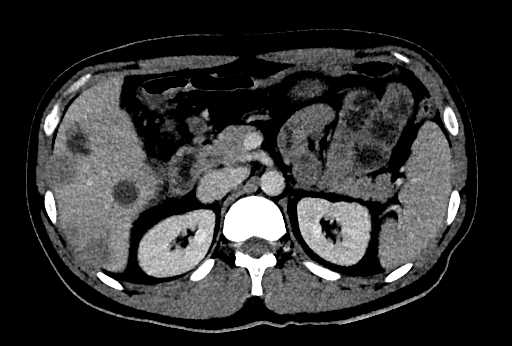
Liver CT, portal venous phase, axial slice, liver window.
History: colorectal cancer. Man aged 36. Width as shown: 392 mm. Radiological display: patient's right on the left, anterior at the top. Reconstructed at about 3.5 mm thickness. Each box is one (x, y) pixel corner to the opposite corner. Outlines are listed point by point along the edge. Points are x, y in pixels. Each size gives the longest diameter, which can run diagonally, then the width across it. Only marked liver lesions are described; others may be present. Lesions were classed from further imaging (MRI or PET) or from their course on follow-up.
FINDINGS: Three marked areas are seen in the liver on this slice. Areas 1 and 2 are parts of one outlined lesion. (1) Heterogeneous lesion, 5.0 x 2.7 cm, in the right hepatic lobe, outline 75,123 79,124 89,132 91,152 89,156 83,157 77,161 74,166 73,176 68,182 60,184 55,183 50,178 51,163 56,158 61,158 67,153 64,146 64,143 66,141 65,131 68,127. (2) 4.3 x 2.8 cm mildly hypoattenuating lesion in the right lobe, posteriorly, within (68, 225) to (114, 265). (3) Rounded hypoattenuating lesion, 2.0 x 1.9 cm, in the right hepatic lobe, within (114, 181) to (138, 206). Area 1's attenuation varies from about 20 to 65 HU, relative to about 85 HU in the background liver.
Conclusion: Multiple liver lesions, up to 5.0 cm here.
Result of further work-up: All of them proved malignant.